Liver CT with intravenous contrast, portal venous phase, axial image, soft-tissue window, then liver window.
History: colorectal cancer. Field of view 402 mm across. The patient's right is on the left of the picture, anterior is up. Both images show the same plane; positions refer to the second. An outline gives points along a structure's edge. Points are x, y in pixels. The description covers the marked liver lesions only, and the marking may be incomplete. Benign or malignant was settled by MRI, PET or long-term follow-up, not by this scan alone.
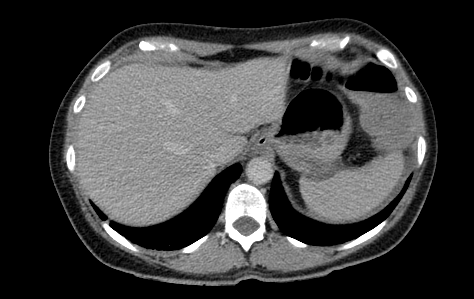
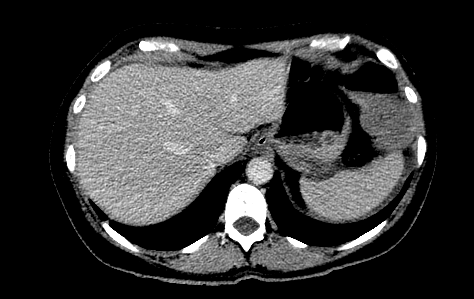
Description: No focal lesion was marked in the liver shown.